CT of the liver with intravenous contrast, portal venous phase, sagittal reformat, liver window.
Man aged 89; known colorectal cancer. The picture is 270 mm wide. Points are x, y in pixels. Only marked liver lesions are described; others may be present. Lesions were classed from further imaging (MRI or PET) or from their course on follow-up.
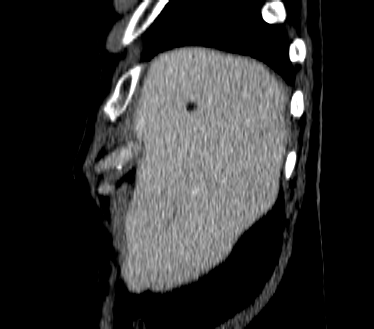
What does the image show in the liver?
There is a hypoattenuating focal lesion in the right lobe, measuring about 9 mm.
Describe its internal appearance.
It is too small to characterize.
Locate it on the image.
It lies at (191, 104).
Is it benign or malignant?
On further imaging or long-term follow-up, it proved benign.